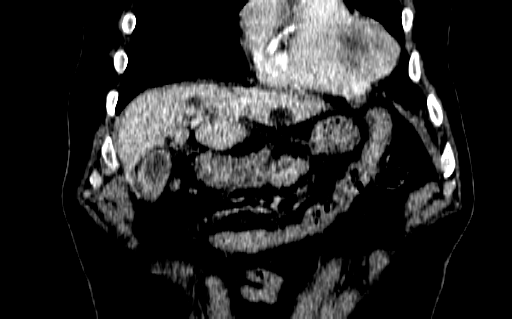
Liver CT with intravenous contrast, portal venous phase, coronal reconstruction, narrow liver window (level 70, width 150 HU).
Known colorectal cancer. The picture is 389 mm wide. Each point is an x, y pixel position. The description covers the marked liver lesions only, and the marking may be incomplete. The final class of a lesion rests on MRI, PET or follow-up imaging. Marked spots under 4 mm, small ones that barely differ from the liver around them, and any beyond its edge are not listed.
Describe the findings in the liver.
At least three marked liver lesions are seen on this plane.
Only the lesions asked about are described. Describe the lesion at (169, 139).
Hypoattenuating focal lesion in the liver, about 6 mm. It is too small to characterize on this CT alone. It was classed as benign on MRI, PET or follow-up.
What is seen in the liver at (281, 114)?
Rounded markedly hypoattenuating lesion in the left hepatic lobe, subcapsular, about 18 by 16 mm. It has about 80 HU lower attenuation than the background liver (10 versus 90 HU). It proved benign.
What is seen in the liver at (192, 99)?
Hypoattenuating lesion in the liver, about 12 by 9 mm. This plane passes through the anterior margin of the lesion. It measures about 30 HU relative to about 90 HU in the background liver. It is well circumscribed. It proved to be benign.